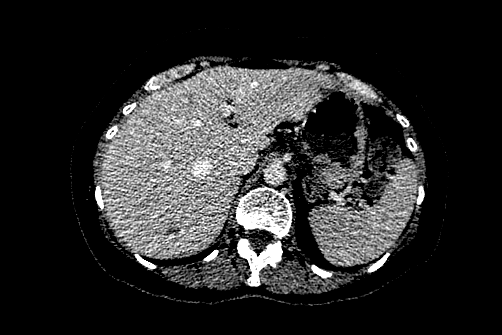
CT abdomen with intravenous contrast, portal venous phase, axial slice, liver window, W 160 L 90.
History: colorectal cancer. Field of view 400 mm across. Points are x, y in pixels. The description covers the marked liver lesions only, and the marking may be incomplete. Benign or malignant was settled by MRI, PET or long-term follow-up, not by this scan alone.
An ovoid hypoattenuating focal lesion is seen in the right lobe, posteriorly; it measures about 1.3 x 0.9 cm on this slice. It has about 40 HU lower attenuation than the background liver (65 versus 105 HU). It lies at (171, 229). On further imaging or long-term follow-up, it proved malignant.